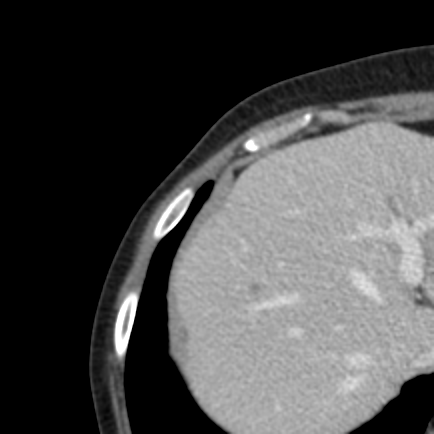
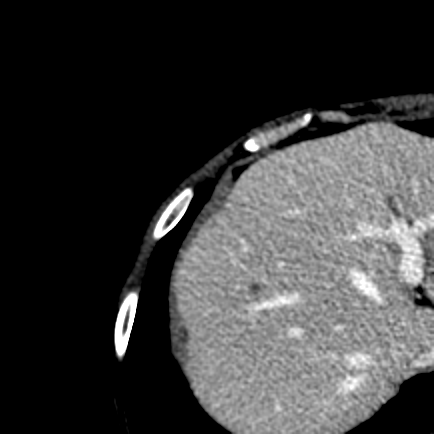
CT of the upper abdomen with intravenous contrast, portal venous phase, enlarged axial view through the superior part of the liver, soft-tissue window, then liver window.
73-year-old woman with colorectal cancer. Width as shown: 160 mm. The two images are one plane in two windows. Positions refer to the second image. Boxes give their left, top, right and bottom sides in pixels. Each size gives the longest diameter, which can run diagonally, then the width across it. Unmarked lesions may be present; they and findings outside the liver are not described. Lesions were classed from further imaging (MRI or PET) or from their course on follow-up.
Hypoattenuating lesion in the right lobe, about 6 mm. It is too small to characterize on this CT alone. Location on the image: left=248, top=280, right=263, bottom=297. On further imaging or long-term follow-up, it proved benign.